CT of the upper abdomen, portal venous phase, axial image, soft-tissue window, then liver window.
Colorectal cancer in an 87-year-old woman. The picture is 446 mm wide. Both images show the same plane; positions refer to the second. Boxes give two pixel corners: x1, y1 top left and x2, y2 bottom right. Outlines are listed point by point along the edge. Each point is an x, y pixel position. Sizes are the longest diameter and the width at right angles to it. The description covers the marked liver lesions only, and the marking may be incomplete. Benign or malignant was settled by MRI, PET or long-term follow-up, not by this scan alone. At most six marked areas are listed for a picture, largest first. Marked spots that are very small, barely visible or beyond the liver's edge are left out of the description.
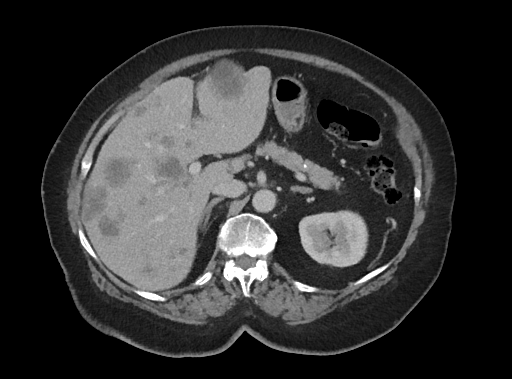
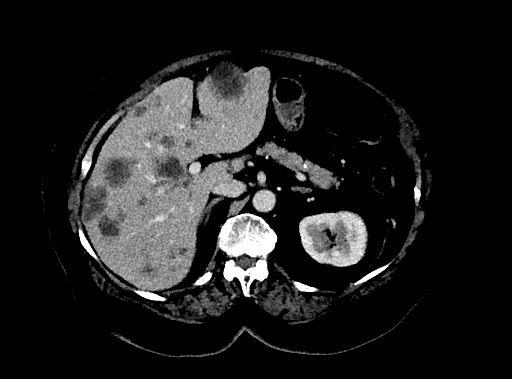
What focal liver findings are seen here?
This slice shows at least ten marked areas in the liver. Areas 2 and 3 join outside this slice. (1) 34 by 31 mm round heterogeneous mass lesion in the left lobe, subcapsular, with the slice passing through its superior margin, within x1=210 y1=61 x2=247 y2=97. (2) Hypoattenuating lesion, 48 by 28 mm, about 40 HU, in the right liver lobe, outline 96,187 101,187 106,189 107,201 103,214 106,215 110,220 115,221 117,223 118,233 115,235 108,235 102,232 100,219 98,217 94,216 88,219 87,217 88,212 86,208 85,200 87,189. (3) 31 by 26 mm hypoattenuating lesion in the right hepatic lobe, about 40 HU, within x1=103 y1=158 x2=134 y2=188. (4) Hypoattenuating lesion, 24 by 19 mm, about 30 HU, in the liver, within x1=158 y1=157 x2=184 y2=180. (5) 12 by 10 mm rounded hypoattenuating focal lesion in the right hepatic lobe, about 45 HU, with the slice passing through its superior margin, within x1=133 y1=105 x2=146 y2=116. (6) Ovoid hypoattenuating lesion, 11 by 8 mm, about 45 HU, in the liver, within x1=162 y1=136 x2=173 y2=145.
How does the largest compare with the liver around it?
Most of area 1 measures between 10 and 40 HU, relative to about 80 HU in the background liver.
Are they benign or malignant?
Areas 1, 2, 3, 5 and 6 were malignant; area 4 was benign.